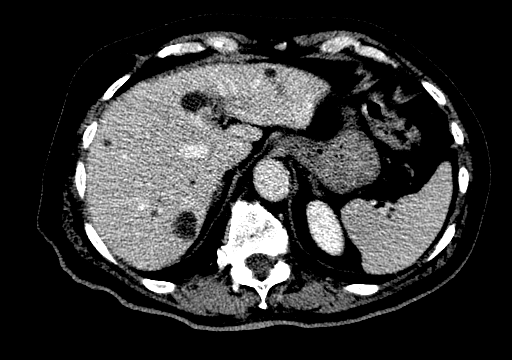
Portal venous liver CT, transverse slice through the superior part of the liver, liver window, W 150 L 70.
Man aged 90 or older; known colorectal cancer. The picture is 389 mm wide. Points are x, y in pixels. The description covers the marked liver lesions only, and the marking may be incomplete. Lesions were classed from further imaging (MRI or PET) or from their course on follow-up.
FINDINGS: This slice shows six marked liver lesions. (1) Round markedly hypoattenuating lesion, 23 x 19 mm, in the right lobe, posteriorly, at (185, 226). (2) 21 x 15 mm markedly hypoattenuating focal lesion in the liver, at (194, 102). (3) 11 x 8 mm ovoid markedly hypoattenuating focal lesion in the left hepatic lobe, at (271, 73). (4) 11 x 8 mm ovoid hypoattenuating lesion in the left lobe, with the slice passing through its superior margin, at (280, 90). (5) 6 mm hypoattenuating lesion in the right liver lobe, at (107, 143). (6) 4 mm hypoattenuating lesion in the right liver lobe, at (192, 182). Lesions 5 and 6 are too small to characterize. Lesion 1's attenuation is about 15 HU; the background liver is about 90 HU. It is well circumscribed.
Conclusion: Multiple liver lesions in both lobes, up to 23 mm here. All are hypoattenuating to the liver.
Final classification: All of them were benign.